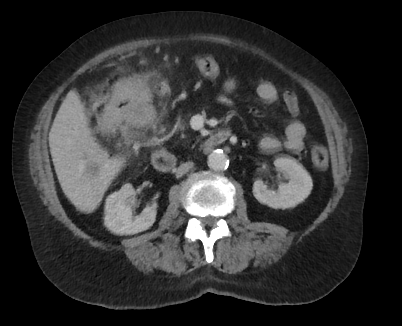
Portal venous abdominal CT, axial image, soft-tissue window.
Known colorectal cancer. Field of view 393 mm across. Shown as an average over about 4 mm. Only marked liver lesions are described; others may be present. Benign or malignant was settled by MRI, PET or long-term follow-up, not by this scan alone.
A hypoattenuating lesion is seen in the right liver lobe; it measures about 16 by 15 mm on this slice. Its attenuation is about 50 HU; the background liver is about 85 HU. It was classed as benign on MRI, PET or follow-up.